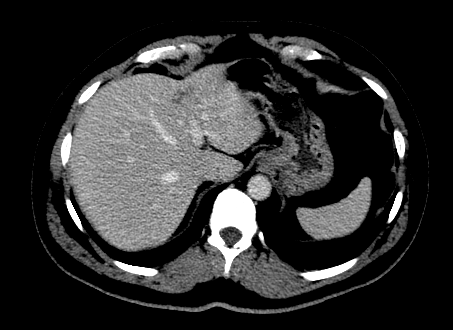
CT abdomen, portal venous phase, series of 4 axial images, cranial to caudal, liver window.
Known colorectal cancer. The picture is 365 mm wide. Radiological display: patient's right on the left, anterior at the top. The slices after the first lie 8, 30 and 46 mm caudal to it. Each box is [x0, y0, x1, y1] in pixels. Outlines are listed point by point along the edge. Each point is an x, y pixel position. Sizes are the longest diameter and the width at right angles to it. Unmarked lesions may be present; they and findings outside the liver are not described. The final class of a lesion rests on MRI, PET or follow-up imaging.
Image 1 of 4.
This slice shows a hypoattenuating focal lesion of about 17 x 9 mm in the liver. This slice passes through the superior margin of the lesion. It has about 30 HU lower attenuation than the background liver (60 versus 90 HU). Its edge follows 179,86 184,89 188,89 189,92 184,96 180,103 174,103 173,99 178,95 177,89.
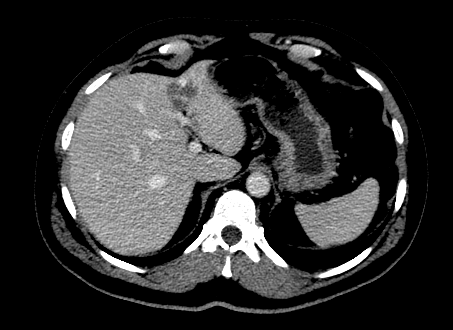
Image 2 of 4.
This slice shows a heterogeneous lesion of about 26 x 26 mm in the liver. Its attenuation varies from about 50 to 85 HU, relative to about 100 HU in the background liver. Position: [167, 78, 198, 109].
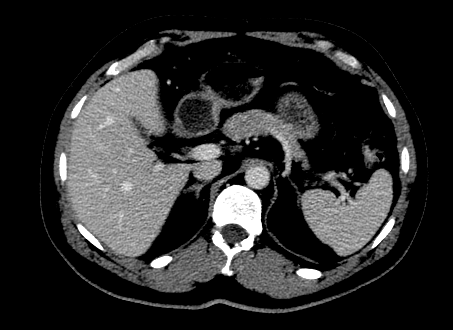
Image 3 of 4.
No focal lesion was marked in the liver shown. The liver measures about 100 HU.
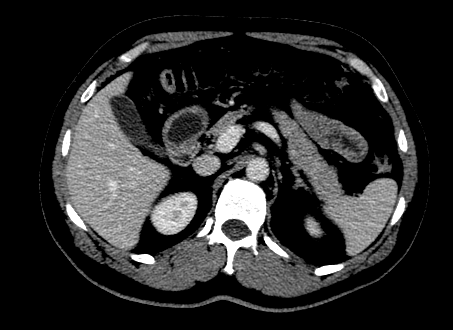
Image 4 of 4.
No focal liver lesion is marked on this slice. Liver attenuation is about 100 HU.
Conclusion: The scan shows one marked liver lesion. It has a longest axial diameter of 27 mm over all slices and a craniocaudal extent of 22 mm; its volume is about 5.8 mL.
Outcome: Benign.